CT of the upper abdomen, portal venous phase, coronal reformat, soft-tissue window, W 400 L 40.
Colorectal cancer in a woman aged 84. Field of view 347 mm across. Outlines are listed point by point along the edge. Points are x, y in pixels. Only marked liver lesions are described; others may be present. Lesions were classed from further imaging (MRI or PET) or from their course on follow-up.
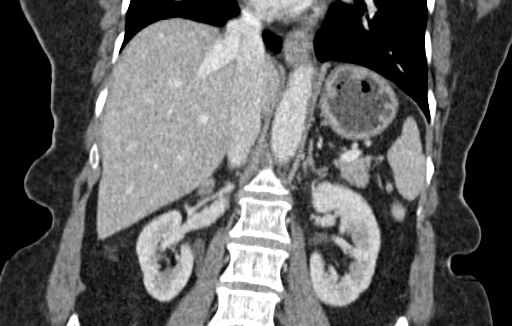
Liver: No focal liver lesion is marked on this plane.